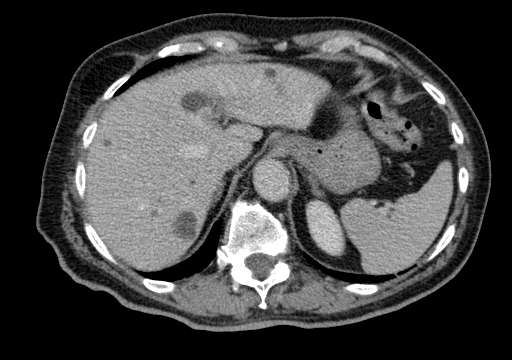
CT of the upper abdomen, portal venous phase, axial, coronal and sagittal views through a lesion, abdominal window (level 50, width 350 HU).
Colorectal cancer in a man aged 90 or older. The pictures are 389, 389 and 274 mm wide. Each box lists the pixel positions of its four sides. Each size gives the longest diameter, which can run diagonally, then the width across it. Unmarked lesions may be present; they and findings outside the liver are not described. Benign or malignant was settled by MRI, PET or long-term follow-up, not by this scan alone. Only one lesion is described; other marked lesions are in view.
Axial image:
A rounded markedly hypoattenuating focal lesion is seen in the right hepatic lobe, posteriorly; it measures about 23 by 19 mm on this slice. It measures about 15 HU relative to about 90 HU in the background liver. It is well circumscribed. Its bounding box is left=171, top=211, right=196, bottom=240.
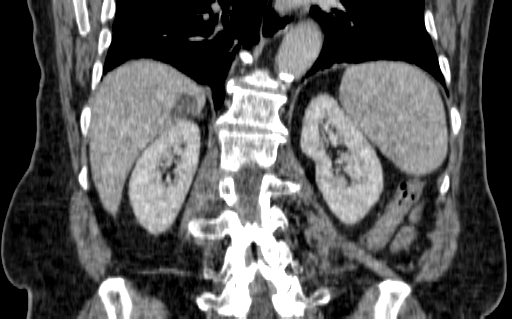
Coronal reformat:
22 by 17 mm. Location on the image: left=171, top=92, right=197, bottom=117.
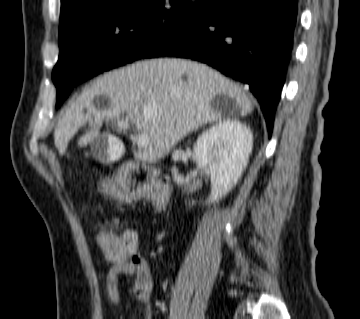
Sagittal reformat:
26 by 19 mm. Its bounding box is left=210, top=92, right=241, bottom=117.
Impression: Over all its slices, the lesion spans 21 mm transverse, 24 mm anteroposterior and 22 mm craniocaudal, volume about 4.2 mL.
Outcome: MRI, PET or follow-up imaging showed it to be benign.